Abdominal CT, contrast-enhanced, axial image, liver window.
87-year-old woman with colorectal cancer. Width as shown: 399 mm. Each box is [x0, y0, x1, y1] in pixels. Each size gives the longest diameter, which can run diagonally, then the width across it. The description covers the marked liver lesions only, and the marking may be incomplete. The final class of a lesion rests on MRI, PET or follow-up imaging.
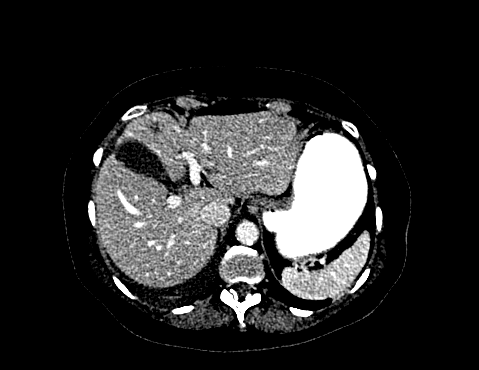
Liver: Hypoattenuating focal lesion in the liver, about 12 x 9 mm. It measures about 55 HU relative to about 100 HU in the background liver. Position: [150, 122, 162, 136].
Conclusion: Hypoattenuating focal lesion in the liver, up to 12 mm here.
Outcome: Benign.